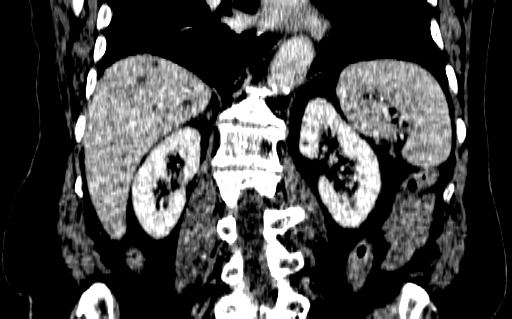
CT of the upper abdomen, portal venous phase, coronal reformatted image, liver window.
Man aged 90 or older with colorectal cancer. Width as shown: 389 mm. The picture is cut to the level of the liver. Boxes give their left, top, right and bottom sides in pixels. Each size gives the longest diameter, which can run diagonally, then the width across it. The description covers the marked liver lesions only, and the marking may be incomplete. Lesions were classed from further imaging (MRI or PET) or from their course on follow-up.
Description: Three marked liver lesions are seen on this plane. (1) 9 mm hypoattenuating lesion in the right liver lobe, within left=138, top=74, right=147, bottom=83. (2) 9 mm hypoattenuating lesion in the right lobe, with the plane passing through its anterior margin, within left=183, top=97, right=192, bottom=107. (3) 8 by 5 mm hypoattenuating lesion in the right liver lobe, near the dome, within left=151, top=61, right=159, bottom=67. Lesion 3 is too small to characterize.
Conclusion: Multiple liver lesions in the right lobe, up to 9 mm here. All are hypoattenuating to the liver.
Outcome: MRI, PET or follow-up imaging showed all of them to be benign.